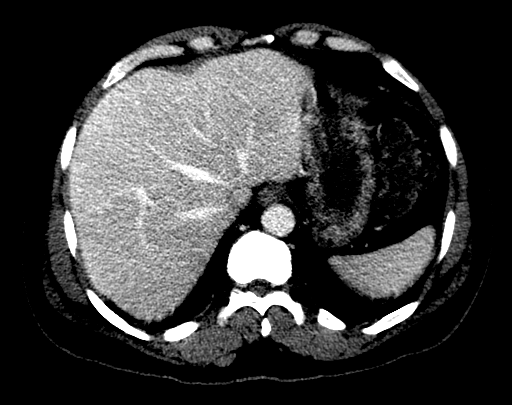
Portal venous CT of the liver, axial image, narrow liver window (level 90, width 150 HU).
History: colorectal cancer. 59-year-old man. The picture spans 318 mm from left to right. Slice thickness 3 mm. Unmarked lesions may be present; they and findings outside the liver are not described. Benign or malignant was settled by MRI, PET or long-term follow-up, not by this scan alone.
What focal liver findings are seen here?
No liver lesion is outlined on this slice. Liver attenuation is about 115 HU.